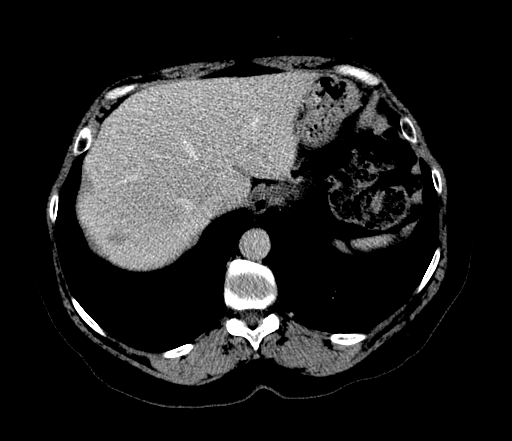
CT of the liver, contrast-enhanced, axial, coronal and sagittal views through a lesion, liver window.
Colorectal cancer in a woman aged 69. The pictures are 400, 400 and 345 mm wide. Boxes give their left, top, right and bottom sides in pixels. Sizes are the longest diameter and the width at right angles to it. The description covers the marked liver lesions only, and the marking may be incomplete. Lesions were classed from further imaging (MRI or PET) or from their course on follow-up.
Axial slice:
Hypoattenuating lesion in the right liver lobe, about 1.8 x 1.0 cm. It has about 20 HU lower attenuation than the background liver (65 versus 85 HU). Its bounding box is left=105, top=231, right=128, bottom=245.
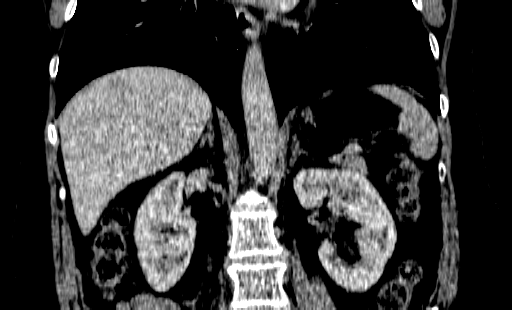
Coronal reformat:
1.7 x 1.0 cm. Its bounding box is left=105, top=79, right=125, bottom=89.
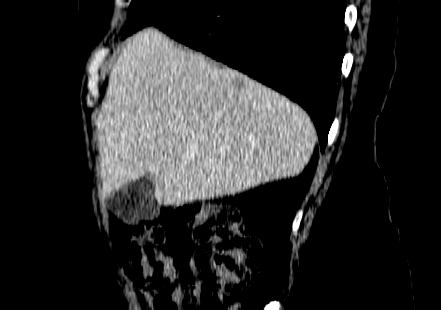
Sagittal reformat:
1.3 x 1.0 cm. Position: left=231, top=79, right=245, bottom=89.
IMPRESSION: Across all its slices, the lesion extends 2.0 cm transverse, 1.3 cm anteroposterior and 0.8 cm craniocaudal, with a volume of about 1 mL.
Outcome: MRI, PET or follow-up imaging showed it to be malignant.